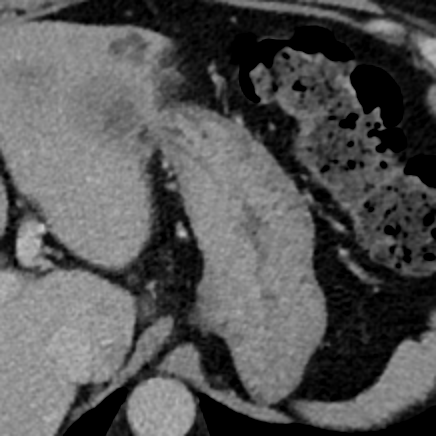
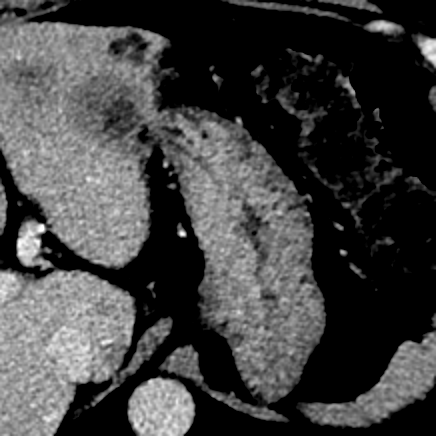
CT of the liver, portal venous phase, enlarged part of an axial slice through the mid liver, shown in an abdominal window and a narrow liver window.
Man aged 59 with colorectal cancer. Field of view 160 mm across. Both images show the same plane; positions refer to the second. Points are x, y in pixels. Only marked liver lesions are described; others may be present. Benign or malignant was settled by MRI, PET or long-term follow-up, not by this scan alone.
- Findings: Three marked liver lesions are seen on this slice. (1) 32 by 28 mm heterogeneous mass in the left lobe, at (103, 106). (2) Oval hypoattenuating focal lesion, 18 by 10 mm, about 55 HU, in the left liver lobe, with the slice passing through its superior margin, at (26, 74). (3) 16 by 11 mm hypoattenuating lesion in the left hepatic lobe, about 25 HU, at (130, 49).
- Appearance: Most of lesion 1 measures between 30 and 55 HU, relative to about 75 HU in the background liver.
- Impression: Multiple liver lesions in the left lobe, up to 32 mm here.
- Outcome: Malignant: lesions 1 and 2. Benign: lesion 3.